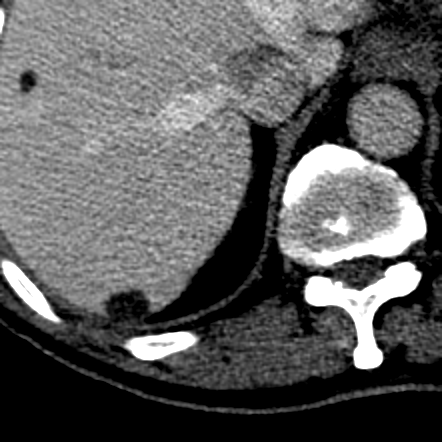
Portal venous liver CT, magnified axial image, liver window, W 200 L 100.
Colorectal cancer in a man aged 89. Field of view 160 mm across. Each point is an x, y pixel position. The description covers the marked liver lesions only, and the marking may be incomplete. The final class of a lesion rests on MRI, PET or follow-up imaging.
Findings: This slice shows two marked liver lesions. (1) Markedly hypoattenuating focal lesion, 18 by 12 mm, in the right hepatic lobe, posteriorly, at (126, 308). (2) 9 mm hypoattenuating focal lesion in the right lobe, at (27, 81). Lesion 2 is under 1 cm, too small to characterize on CT. Lesion 1 measures about 10 HU relative to about 105 HU in the background liver. It is well defined.
Summary: Two liver lesions in the right lobe, the larger 18 mm on this slice.
Final class: Both were benign.